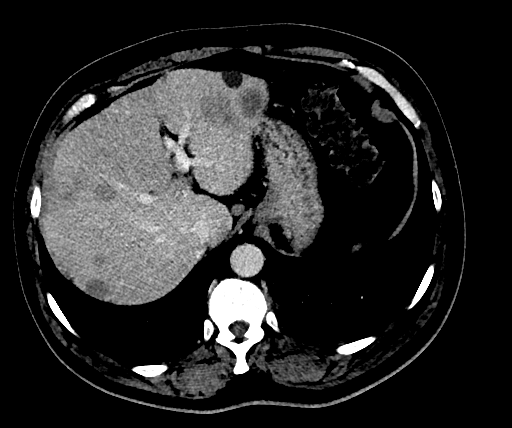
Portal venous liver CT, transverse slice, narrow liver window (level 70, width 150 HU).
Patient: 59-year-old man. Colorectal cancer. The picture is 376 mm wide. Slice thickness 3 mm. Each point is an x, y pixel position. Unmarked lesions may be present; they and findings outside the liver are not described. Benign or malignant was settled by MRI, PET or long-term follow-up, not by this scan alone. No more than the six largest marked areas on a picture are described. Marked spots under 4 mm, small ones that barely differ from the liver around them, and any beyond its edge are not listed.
Findings: At least five marked liver lesions are seen on this slice. (1) Hypoattenuating lesion, 1.9 x 1.5 cm, in the left liver lobe, at (252, 101). (2) 2.2 x 1.2 cm mildly hypoattenuating lesion in the right hepatic lobe, about 70 HU, at (72, 197). (3) 1.7 x 1.3 cm ovoid hypoattenuating focal lesion in the right liver lobe, about 65 HU, at (104, 193). (4) Oval markedly hypoattenuating lesion, 1.7 x 1.3 cm, about 10 HU, in the left hepatic lobe, subcapsular, at (232, 79). (5) Hypoattenuating lesion, 1.6 x 1.2 cm, about 50 HU, in the right liver lobe, posteriorly, at (96, 286). Lesion 1 has about 30 HU lower attenuation than the background liver (45 versus 75 HU).
IMPRESSION: Multiple liver lesions in both lobes, up to 2.2 cm here. All are hypoattenuating to the liver.
Result of further work-up: Malignant: lesions 1, 2, 3 and 5. Benign: lesion 4.